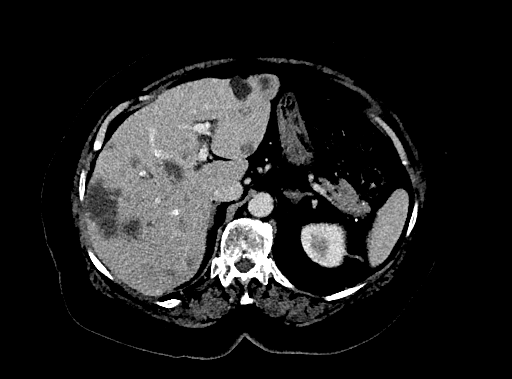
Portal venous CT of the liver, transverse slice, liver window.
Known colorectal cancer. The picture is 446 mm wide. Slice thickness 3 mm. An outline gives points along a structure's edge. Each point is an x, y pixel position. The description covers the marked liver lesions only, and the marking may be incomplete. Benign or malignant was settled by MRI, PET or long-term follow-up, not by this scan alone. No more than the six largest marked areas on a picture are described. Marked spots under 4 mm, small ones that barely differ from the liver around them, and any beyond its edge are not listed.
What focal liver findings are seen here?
At least seven marked areas are seen in the liver on this slice. Areas 1 and 6 are parts of one outlined lesion. (1) 6.3 x 3.8 cm hypoattenuating mass in the right liver lobe, outline 99,180 103,182 106,188 120,189 121,195 118,198 118,220 120,223 124,223 131,219 138,219 140,221 141,226 140,234 136,239 130,238 121,232 115,236 107,238 100,232 96,223 87,216 86,198 90,185. (2) 2.2 x 1.7 cm markedly hypoattenuating lesion in the left liver lobe, subcapsular, about 15 HU, outline 233,76 238,76 248,81 251,84 251,91 240,99 236,97 234,94 230,83 231,77. (3) Hypoattenuating lesion, 2.2 x 1.4 cm, about 40 HU, in the liver, outline 166,160 173,161 180,167 182,167 183,170 182,178 177,180 174,177 168,177 164,171 163,165 164,161. (4) Round hypoattenuating lesion, 1.3 x 1.2 cm, about 35 HU, in the left liver lobe, outline 260,77 269,77 271,80 271,87 266,90 263,90 258,83 258,79. (5) 1.1 x 1.0 cm round hypoattenuating lesion in the left hepatic lobe, subcapsular, about 55 HU, outline 244,144 252,144 253,152 250,154 243,153 242,146. (6) Hypoattenuating lesion, 0.8 cm, in the right hepatic lobe, outline 134,158 139,161 138,164 135,166 131,164 131,160.
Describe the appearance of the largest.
Area 1 has about 45 HU lower attenuation than the background liver (35 versus 80 HU).
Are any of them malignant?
Malignant: areas 1, 4, 5 and 6. Benign: areas 2 and 3.